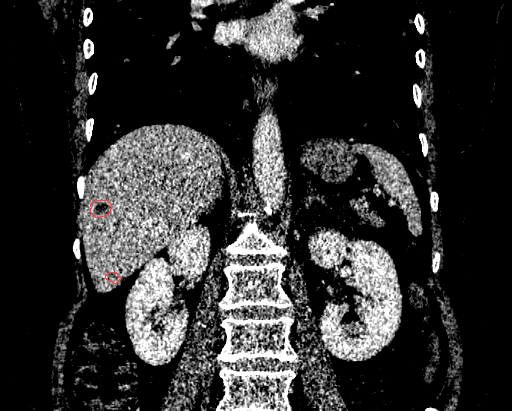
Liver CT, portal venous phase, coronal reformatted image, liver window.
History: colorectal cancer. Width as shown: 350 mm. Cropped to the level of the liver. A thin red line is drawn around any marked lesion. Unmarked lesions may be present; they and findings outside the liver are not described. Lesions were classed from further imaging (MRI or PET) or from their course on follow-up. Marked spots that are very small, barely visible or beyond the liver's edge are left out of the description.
Findings: Hypoattenuating lesion in the right liver lobe, about 1.1 x 0.8 cm. It has about 75 HU lower attenuation than the background liver (20 versus 95 HU). Its margin is well defined.
Impression: Hypoattenuating lesion of 1.1 cm in the right liver lobe.
Final classification: Benign.